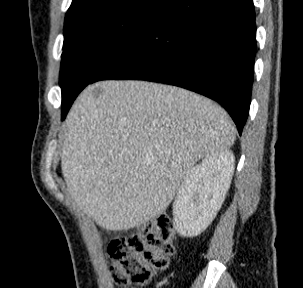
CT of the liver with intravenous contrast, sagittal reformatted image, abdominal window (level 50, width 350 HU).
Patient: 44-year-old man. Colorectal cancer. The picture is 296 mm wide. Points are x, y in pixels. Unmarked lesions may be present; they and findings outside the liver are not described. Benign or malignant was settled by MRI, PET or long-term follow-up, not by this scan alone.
Liver: An oval hypoattenuating lesion is seen in the liver; it measures about 15 x 10 mm on this plane. Its attenuation is about 50 HU; the background liver is about 95 HU. Position: (96, 92).
Conclusion: Oval hypoattenuating lesion in the liver, up to 15 mm here.
Final classification: Malignant.